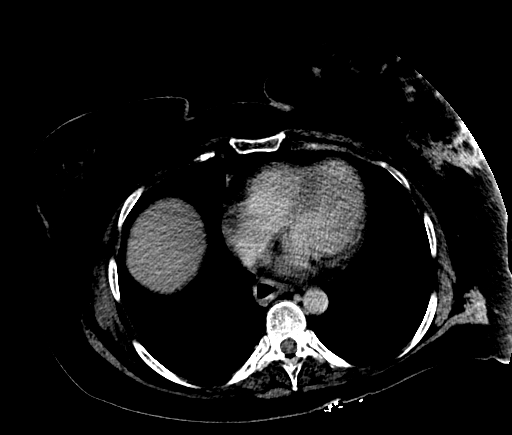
CT of the liver with intravenous contrast, portal venous phase, 6 axial slices from superior to inferior, narrow liver window (level 80, width 150 HU).
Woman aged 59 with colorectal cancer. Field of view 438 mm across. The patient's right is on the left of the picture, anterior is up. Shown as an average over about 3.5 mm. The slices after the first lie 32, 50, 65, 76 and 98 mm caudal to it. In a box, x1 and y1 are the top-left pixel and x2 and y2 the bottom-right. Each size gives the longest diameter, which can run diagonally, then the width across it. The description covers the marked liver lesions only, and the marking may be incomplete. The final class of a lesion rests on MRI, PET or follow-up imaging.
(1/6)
No focal liver lesion is marked on this slice. Liver attenuation is about 80 HU.
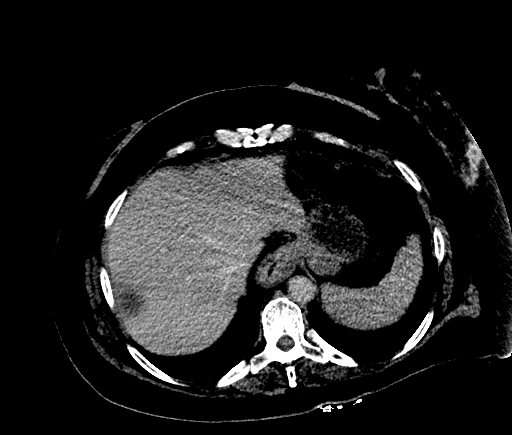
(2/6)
This slice shows two marked liver lesions. (1) Round hypoattenuating lesion, 30 by 28 mm, in the right liver lobe, with the slice passing through its superior margin, within x1=116 y1=285 x2=145 y2=317. (2) Round mildly hypoattenuating focal lesion, 10 by 8 mm, in the liver, with the slice passing through its superior margin, within x1=213 y1=161 x2=222 y2=172. Lesion 1 has about 35 HU lower attenuation than the background liver (50 versus 85 HU). MRI, PET or follow-up imaging showed both to be benign.
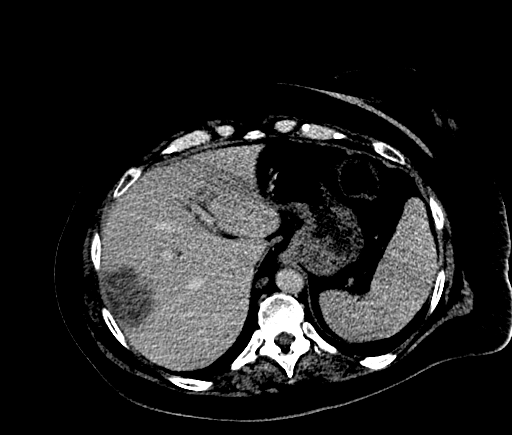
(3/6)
This slice shows a hypoattenuating lesion of about 56 by 43 mm in the right liver lobe. Its attenuation is about 50 HU; the background liver is about 85 HU. It lies within x1=103 y1=267 x2=155 y2=328. It was classed as benign.
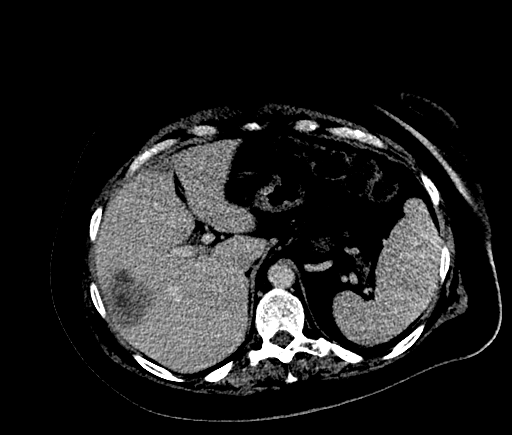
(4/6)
Two focal liver lesions are marked on this slice. (1) 49 by 38 mm hypoattenuating mass in the right lobe, within x1=108 y1=271 x2=151 y2=327. (2) 14 by 11 mm mildly hypoattenuating lesion in the liver, within x1=154 y1=160 x2=169 y2=173. Lesion 1's attenuation is about 55 HU; the background liver is about 85 HU. Malignant: lesion 2. Benign: lesion 1.
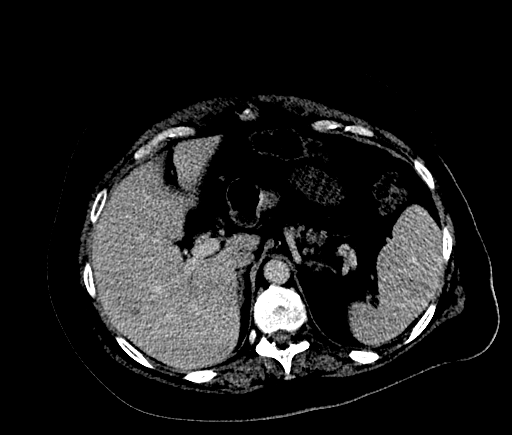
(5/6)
This slice shows a hypoattenuating lesion of about 14 by 11 mm in the liver, subcapsular. It has about 25 HU lower attenuation than the adjacent liver (45 versus 70 HU). Position: x1=153 y1=151 x2=166 y2=167. It was classed as malignant.
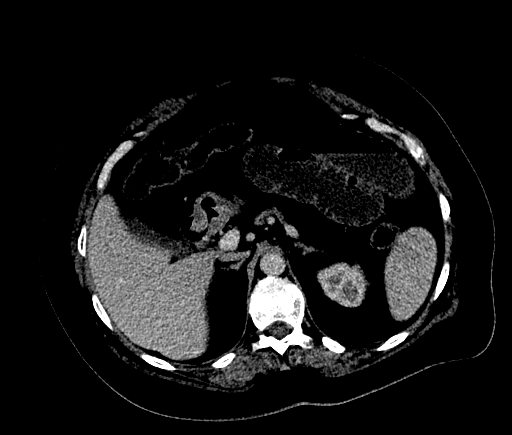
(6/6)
No liver lesion is outlined on this slice. Liver attenuation is about 85 HU.
Impression: The scan shows three marked liver lesions. The largest has a longest axial diameter of 56 mm over all slices and a craniocaudal extent of 49 mm; its volume is about 53 mL.
Outcome: One proved malignant and two benign.